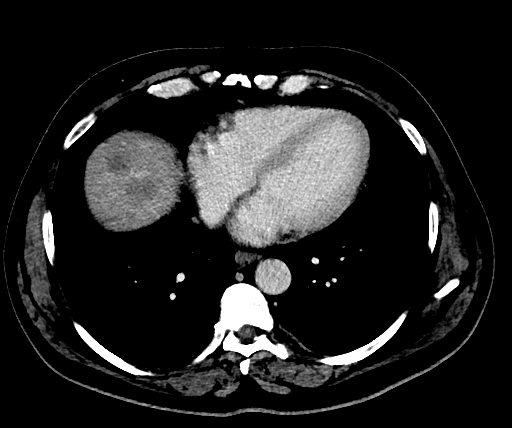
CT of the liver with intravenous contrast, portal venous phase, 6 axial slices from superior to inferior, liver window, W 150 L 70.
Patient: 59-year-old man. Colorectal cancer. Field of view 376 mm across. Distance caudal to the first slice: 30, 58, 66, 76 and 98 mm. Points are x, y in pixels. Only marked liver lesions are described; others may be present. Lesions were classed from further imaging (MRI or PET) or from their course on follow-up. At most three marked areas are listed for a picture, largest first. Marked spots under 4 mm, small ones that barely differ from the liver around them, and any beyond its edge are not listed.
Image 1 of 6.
This slice shows two marked liver lesions. (1) Mildly hypoattenuating focal lesion, 24 by 19 mm, in the right lobe, at (119, 162). (2) 22 by 17 mm mildly hypoattenuating focal lesion in the liver, at (145, 188). Lesion 1's attenuation is about 55 HU; the adjacent liver is about 65 HU. Both proved to be malignant.
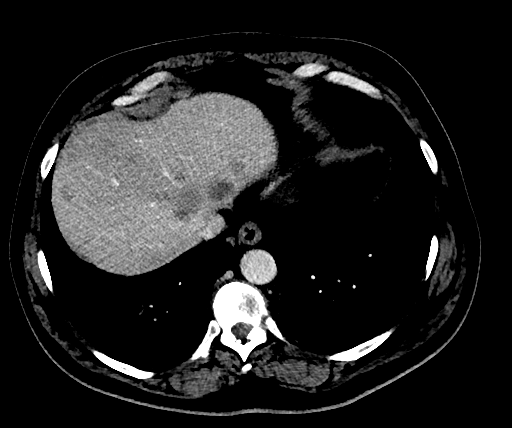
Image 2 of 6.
At least four marked liver lesions are seen on this slice. (1) Mildly hypoattenuating lesion, 35 by 27 mm, in the liver, at (189, 201). (2) 20 by 14 mm oval hypoattenuating lesion in the liver, at (219, 188). (3) 11 by 9 mm mildly hypoattenuating focal lesion in the left lobe, at (239, 166). Lesion 1 has about 20 HU lower attenuation than the background liver (65 versus 85 HU). All of them proved malignant.
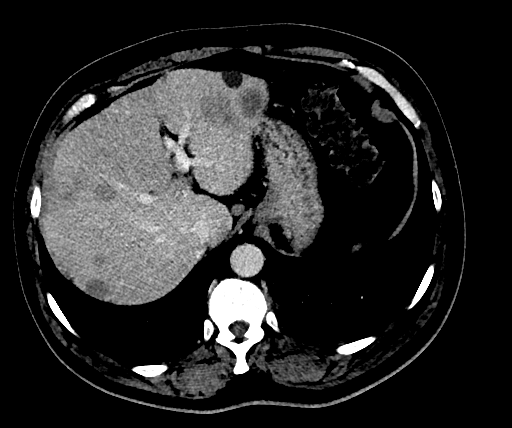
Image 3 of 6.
At least five marked liver lesions are seen on this slice. (1) 19 by 15 mm hypoattenuating lesion in the left liver lobe, at (252, 101). (2) Mildly hypoattenuating lesion, 22 by 12 mm, in the right hepatic lobe, at (72, 197). (3) Ovoid hypoattenuating lesion, 17 by 13 mm, in the right liver lobe, at (104, 193). Lesion 1's attenuation is about 45 HU; the background liver is about 75 HU. Those listed were classed as malignant.
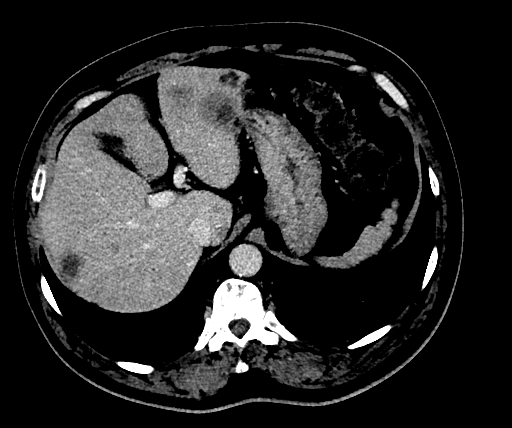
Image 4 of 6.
Four marked liver lesions are seen on this slice. (1) 32 by 28 mm rounded heterogeneous mass in the left liver lobe, at (218, 109). (2) 21 by 17 mm hypoattenuating lesion in the right liver lobe, posteriorly, at (70, 262). (3) 18 by 10 mm ovoid hypoattenuating lesion in the left lobe, with the slice passing through its superior margin, at (178, 92). Most of lesion 1 measures between 30 and 55 HU, relative to about 75 HU in the background liver. Those listed were classed as malignant.
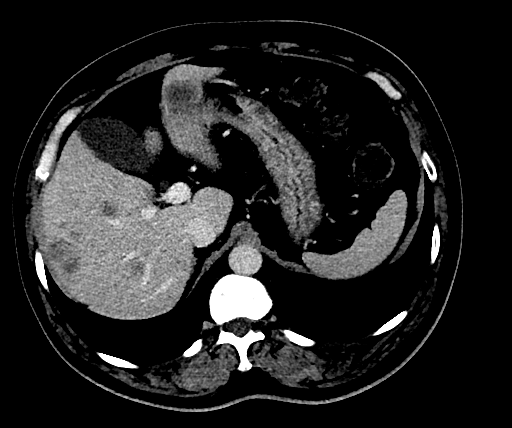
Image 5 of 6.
At least five marked liver lesions are seen on this slice. (1) 25 by 25 mm rounded hypoattenuating lesion in the liver, at (182, 97). (2) 30 by 21 mm oval mildly hypoattenuating mass lesion in the right liver lobe, posteriorly, at (61, 250). (3) Hypoattenuating focal lesion, 13 by 10 mm, in the right lobe, at (110, 209). Lesion 1 has about 25 HU lower attenuation than the adjacent liver (40 versus 65 HU). All of them proved to be malignant.
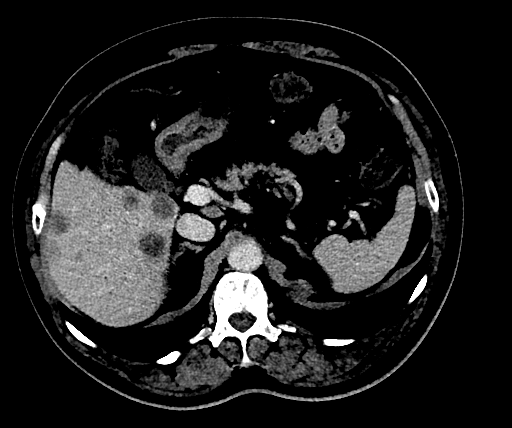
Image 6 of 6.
This slice shows at least five marked areas in the liver. Some of them join outside this slice. (1) 20 by 18 mm rounded hypoattenuating lesion in the right lobe, at (154, 244). (2) Hypoattenuating lesion, 20 by 16 mm, in the right lobe, at (60, 225). (3) 18 by 16 mm round hypoattenuating lesion in the liver, at (162, 207). Area 1 has about 50 HU lower attenuation than the background liver (30 versus 80 HU). All of them proved to be malignant.
IMPRESSION: More than 15 liver lesions are marked in the scan in both lobes. The largest by volume has a longest axial diameter of 30 mm over all slices and a craniocaudal extent of 48 mm; its volume is about 14 mL.
Outcome: Some proved malignant and some benign.